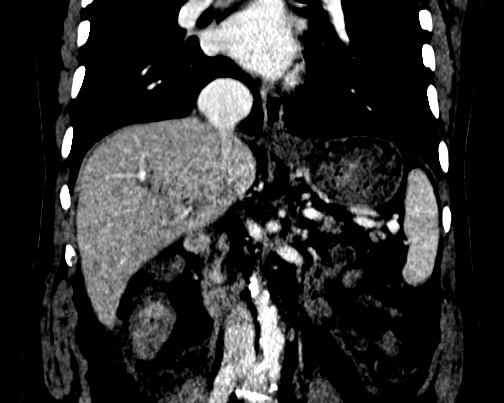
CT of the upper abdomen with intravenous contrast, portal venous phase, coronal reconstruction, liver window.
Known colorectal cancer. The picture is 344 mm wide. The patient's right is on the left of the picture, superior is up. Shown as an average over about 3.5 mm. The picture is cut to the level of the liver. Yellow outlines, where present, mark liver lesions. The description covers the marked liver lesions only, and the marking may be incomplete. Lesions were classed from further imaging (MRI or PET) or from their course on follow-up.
FINDINGS: No liver lesion was outlined on this plane. The liver measures about 105 HU.